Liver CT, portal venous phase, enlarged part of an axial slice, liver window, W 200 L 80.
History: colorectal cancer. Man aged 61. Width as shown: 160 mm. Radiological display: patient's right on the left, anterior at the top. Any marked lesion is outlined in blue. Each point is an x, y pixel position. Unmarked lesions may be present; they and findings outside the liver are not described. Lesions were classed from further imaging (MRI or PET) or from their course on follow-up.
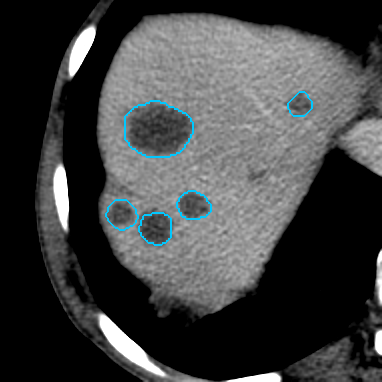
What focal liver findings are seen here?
Five marked liver lesions are seen on this slice. (1) Hypoattenuating focal lesion, 28 by 23 mm, in the right lobe, at (155, 130). (2) Round hypoattenuating lesion, 13 by 13 mm, in the right liver lobe, at (156, 228). (3) Hypoattenuating focal lesion, 14 by 11 mm, in the right lobe, at (192, 205). (4) Hypoattenuating lesion, 9 mm, in the right hepatic lobe, at (121, 214). (5) 7 mm hypoattenuating lesion in the liver, at (300, 105). Lesion 4 is under 1 cm, too small to characterize on CT.
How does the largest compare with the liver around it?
Lesion 1 measures about 30 HU relative to about 90 HU in the background liver. It is well circumscribed.
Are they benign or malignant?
All of them proved malignant.